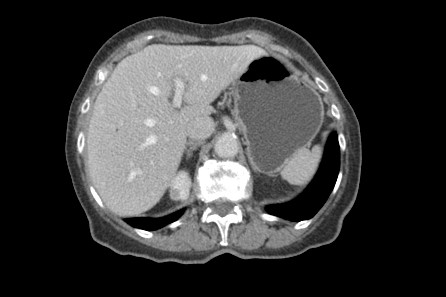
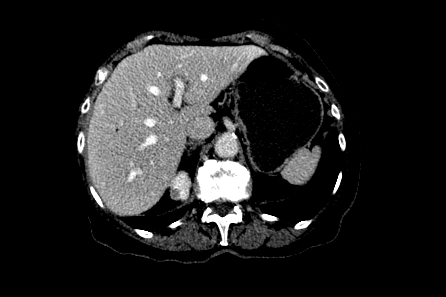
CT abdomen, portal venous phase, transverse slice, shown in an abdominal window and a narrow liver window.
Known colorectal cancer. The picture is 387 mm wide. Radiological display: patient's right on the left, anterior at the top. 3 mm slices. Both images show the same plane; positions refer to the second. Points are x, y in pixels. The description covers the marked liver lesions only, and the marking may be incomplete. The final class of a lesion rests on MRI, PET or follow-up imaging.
A hypoattenuating lesion is seen in the right liver lobe; it measures about 4 mm on this slice. It is too small to characterize. Location on the image: (117, 129). MRI, PET or follow-up imaging showed it to be benign.